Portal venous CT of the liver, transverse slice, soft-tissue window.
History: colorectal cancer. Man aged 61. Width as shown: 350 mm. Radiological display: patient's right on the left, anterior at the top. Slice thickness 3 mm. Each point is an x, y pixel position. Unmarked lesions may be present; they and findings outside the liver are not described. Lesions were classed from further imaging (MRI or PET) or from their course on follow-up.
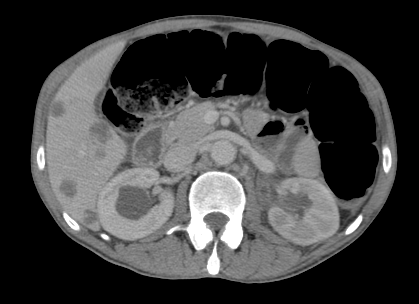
Five marked areas are seen in the liver on this slice. Areas 1 and 5 are parts of one outlined lesion. (1) Round heterogeneous lesion, 2.0 x 1.7 cm, in the right lobe, at (101, 133). (2) Hypoattenuating lesion, 1.6 x 1.4 cm, about 35 HU, in the right hepatic lobe, at (69, 188). (3) 1.3 x 1.1 cm hypoattenuating focal lesion in the right hepatic lobe, about 35 HU, at (90, 216). (4) 1.3 x 1.1 cm hypoattenuating lesion in the right liver lobe, about 30 HU, at (57, 109). (5) 1.1 x 0.9 cm hypoattenuating focal lesion in the right lobe, about 55 HU, at (99, 152). Area 1 measures mostly 25 to 50 HU, relative to about 85 HU in the background liver. All of them were classed as malignant on MRI, PET or follow-up.